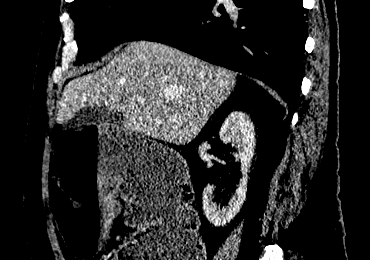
Abdominal CT, contrast-enhanced, sagittal reformatted image, liver window, W 150 L 60.
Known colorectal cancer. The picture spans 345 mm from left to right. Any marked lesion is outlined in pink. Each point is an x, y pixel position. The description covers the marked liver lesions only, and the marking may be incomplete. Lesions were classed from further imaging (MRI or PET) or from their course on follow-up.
{"findings": "No liver lesion is outlined on this plane."}